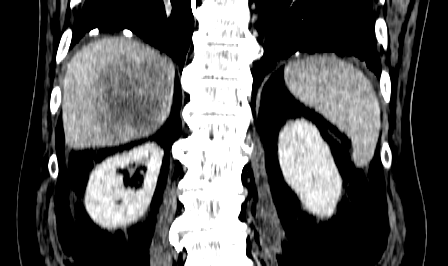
Portal venous liver CT, coronal reconstruction, narrow liver window (level 50, width 150 HU).
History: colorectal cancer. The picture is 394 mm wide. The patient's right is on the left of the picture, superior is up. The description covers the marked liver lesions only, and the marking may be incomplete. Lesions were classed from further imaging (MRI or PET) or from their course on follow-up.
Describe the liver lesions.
This plane shows a heterogeneous lesion of about 87 by 72 mm in the right hepatic lobe.
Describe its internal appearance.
Its attenuation varies from about 30 to 55 HU, relative to about 70 HU in the background liver.
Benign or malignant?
MRI, PET or follow-up imaging showed it to be malignant.